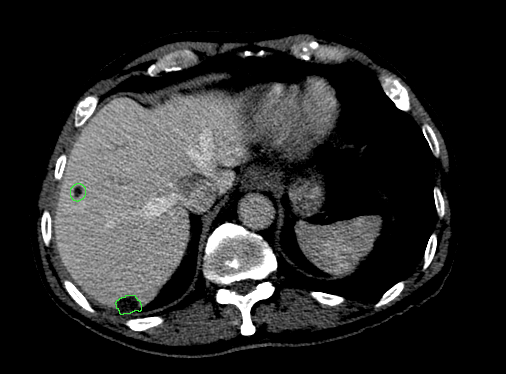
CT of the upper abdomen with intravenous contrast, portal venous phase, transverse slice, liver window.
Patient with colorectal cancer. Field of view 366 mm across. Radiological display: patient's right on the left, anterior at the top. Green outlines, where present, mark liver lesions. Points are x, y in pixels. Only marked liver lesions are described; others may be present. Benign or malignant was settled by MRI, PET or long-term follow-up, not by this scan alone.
{"findings": "This slice shows two marked liver lesions. (1) Oval markedly hypoattenuating lesion, 18 by 12 mm, in the right lobe, posteriorly, at (126, 305). (2) 9 mm hypoattenuating focal lesion in the right liver lobe, at (77, 191). Lesion 2 is too small to characterize on this CT alone.", "appearance": "Lesion 1 has about 95 HU lower attenuation than the background liver (10 versus 105 HU). Its margin is well defined.", "impression": "Two liver lesions in the right lobe, the larger 18 mm on this slice.", "outcome": "On further imaging or long-term follow-up, both proved benign."}